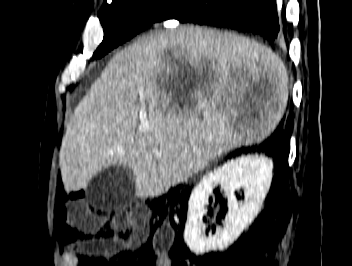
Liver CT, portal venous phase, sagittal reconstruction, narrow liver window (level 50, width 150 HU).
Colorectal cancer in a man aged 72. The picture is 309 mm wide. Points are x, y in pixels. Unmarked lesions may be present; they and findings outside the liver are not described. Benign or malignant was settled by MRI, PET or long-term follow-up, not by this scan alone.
One marked liver lesion is cut in two separate parts on this plane. (1) Heterogeneous mass lesion, 76 x 58 mm, in the right hepatic lobe, at (251, 96). (2) Heterogeneous mass, 69 x 66 mm, mostly 25 to 55 HU, in the right lobe, at (181, 88). Part 1's attenuation varies from about 35 to 60 HU, relative to about 70 HU in the background liver. On further imaging or long-term follow-up, the lesion proved malignant.